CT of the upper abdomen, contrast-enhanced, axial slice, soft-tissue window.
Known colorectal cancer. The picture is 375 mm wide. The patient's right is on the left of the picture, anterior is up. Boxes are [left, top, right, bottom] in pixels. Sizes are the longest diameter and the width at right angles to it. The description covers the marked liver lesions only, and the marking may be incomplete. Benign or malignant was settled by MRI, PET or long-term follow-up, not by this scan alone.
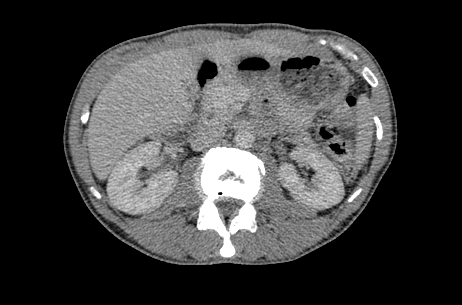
FINDINGS: No liver lesion is outlined on this slice.